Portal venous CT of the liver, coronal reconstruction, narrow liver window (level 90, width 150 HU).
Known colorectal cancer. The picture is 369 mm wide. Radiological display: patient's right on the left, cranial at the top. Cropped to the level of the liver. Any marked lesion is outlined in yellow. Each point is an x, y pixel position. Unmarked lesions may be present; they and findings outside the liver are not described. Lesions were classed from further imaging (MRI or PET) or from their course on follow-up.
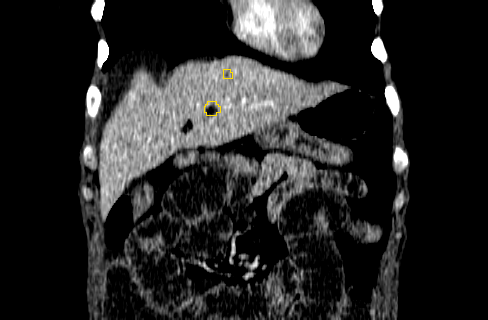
Two marked liver lesions are seen on this plane. (1) 9 mm hypoattenuating lesion in the liver, at (211, 109). (2) 6 x 4 mm hypoattenuating lesion in the left liver lobe, at (227, 74). They are under 1 cm, too small to characterize on CT. MRI, PET or follow-up imaging showed both to be benign.